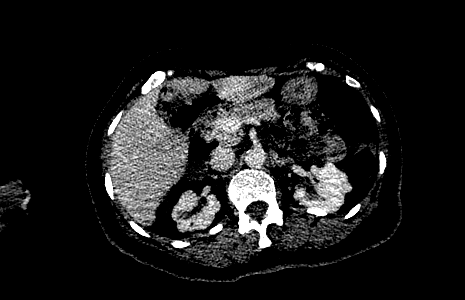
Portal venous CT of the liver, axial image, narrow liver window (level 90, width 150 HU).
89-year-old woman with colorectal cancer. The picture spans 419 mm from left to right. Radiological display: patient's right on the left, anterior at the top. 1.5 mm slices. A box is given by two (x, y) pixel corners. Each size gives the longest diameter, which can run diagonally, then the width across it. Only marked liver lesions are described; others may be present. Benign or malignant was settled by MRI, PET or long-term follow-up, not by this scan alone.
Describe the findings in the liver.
This slice shows an ovoid hypoattenuating lesion of about 2.5 x 1.5 cm in the left liver lobe.
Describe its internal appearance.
It has about 25 HU lower attenuation than the background liver (75 versus 100 HU).
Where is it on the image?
Position: (245, 78)-(270, 94).
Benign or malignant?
It proved malignant.